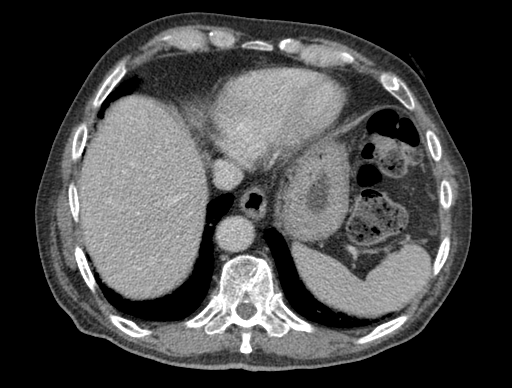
Portal venous abdominal CT, 4 axial slices from superior to inferior, soft-tissue window.
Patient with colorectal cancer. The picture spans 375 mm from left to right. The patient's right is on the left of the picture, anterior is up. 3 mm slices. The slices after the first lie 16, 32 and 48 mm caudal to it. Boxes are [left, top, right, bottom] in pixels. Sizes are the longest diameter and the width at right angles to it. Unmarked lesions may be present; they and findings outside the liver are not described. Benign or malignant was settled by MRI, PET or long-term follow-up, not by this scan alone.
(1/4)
No liver lesion was outlined on this slice. The liver measures about 100 HU.
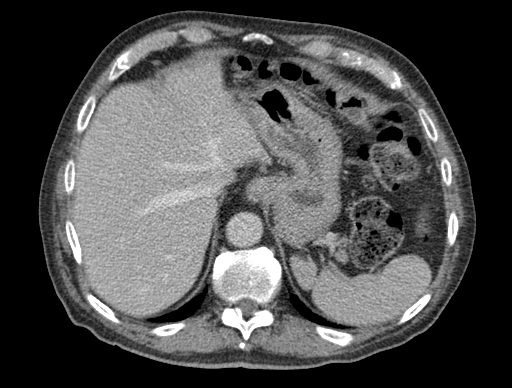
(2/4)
No focal liver lesion is marked on this slice. Liver attenuation is about 100 HU.
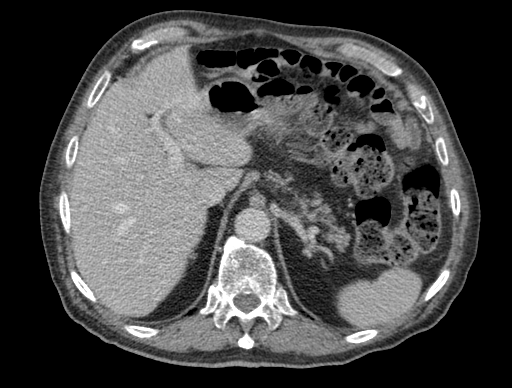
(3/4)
No liver lesion is outlined on this slice. The liver measures about 100 HU.
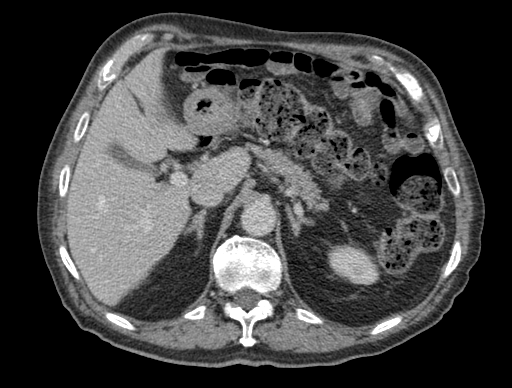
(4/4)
No focal lesion was marked in the liver shown. The liver measures about 100 HU.
Impression: No liver lesion was marked on any slice.